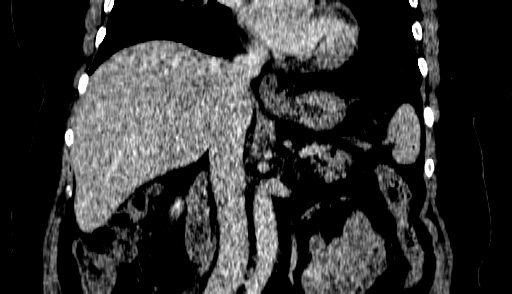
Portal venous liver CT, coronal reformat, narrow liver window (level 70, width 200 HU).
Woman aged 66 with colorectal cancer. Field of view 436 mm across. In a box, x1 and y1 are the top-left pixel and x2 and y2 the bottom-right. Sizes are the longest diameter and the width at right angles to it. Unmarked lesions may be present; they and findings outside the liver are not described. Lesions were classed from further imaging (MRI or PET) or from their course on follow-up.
{"findings": "No focal liver lesion is marked on this plane."}